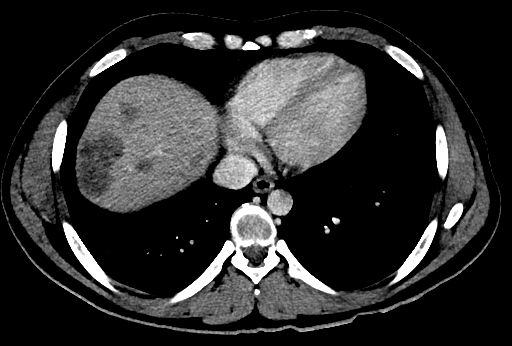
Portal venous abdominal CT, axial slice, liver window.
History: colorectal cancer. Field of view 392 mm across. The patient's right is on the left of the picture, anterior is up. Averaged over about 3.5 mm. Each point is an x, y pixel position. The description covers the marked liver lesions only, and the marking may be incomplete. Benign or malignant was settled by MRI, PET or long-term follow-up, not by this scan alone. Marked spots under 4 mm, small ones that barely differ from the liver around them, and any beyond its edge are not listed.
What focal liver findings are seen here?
At least four marked liver lesions are seen on this slice. (1) Hypoattenuating mass, 5.6 x 3.6 cm, in the right hepatic lobe, extending to the liver capsule, at (97, 155). (2) 1.8 x 1.4 cm hypoattenuating lesion in the right lobe, anteriorly, about 50 HU, with the slice passing through its inferior margin, at (129, 112). (3) 1.6 x 1.1 cm oval mildly hypoattenuating lesion in the liver, about 60 HU, at (200, 160). (4) 1.4 x 1.0 cm hypoattenuating lesion in the right hepatic lobe, about 45 HU, at (146, 166).
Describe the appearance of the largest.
Lesion 1 has about 45 HU lower attenuation than the background liver (35 versus 80 HU).
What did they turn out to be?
All of them were malignant.